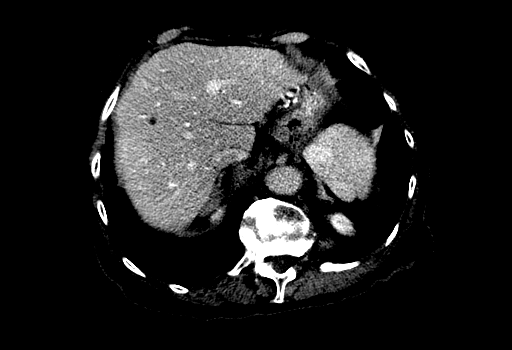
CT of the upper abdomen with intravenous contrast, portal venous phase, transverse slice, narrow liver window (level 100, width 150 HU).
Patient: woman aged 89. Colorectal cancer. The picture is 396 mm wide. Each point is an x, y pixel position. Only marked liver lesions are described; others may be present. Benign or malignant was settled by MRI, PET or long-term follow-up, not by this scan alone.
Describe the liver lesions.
This slice shows a hypoattenuating lesion of about 0.8 cm in the right liver lobe.
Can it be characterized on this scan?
It is too small to characterize on this CT alone.
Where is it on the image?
Location on the image: (152, 121).
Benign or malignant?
It was classed as benign on MRI, PET or follow-up.